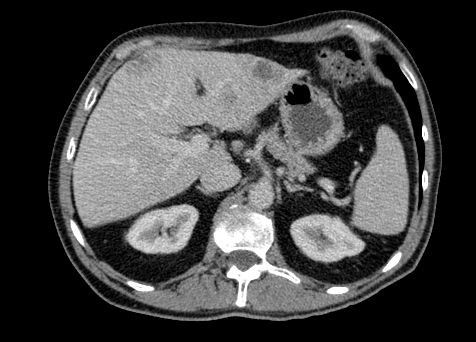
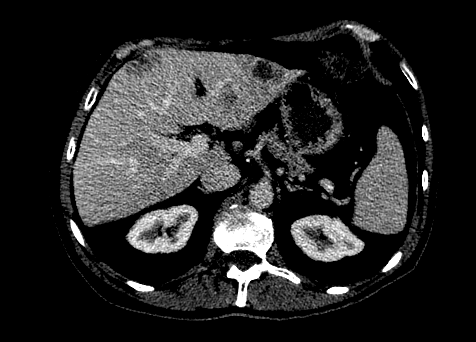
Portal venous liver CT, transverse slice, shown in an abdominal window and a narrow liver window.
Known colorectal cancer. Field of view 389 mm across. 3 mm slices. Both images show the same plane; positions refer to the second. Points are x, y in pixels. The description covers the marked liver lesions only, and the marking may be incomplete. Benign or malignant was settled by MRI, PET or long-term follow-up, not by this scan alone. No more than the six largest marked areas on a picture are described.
Description: This slice shows three marked liver lesions. (1) Heterogeneous lesion, 3.5 x 2.6 cm, in the left liver lobe, subcapsular, at (267, 73). (2) Heterogeneous lesion, 2.9 x 1.5 cm, mostly 50 to 85 HU, in the liver, at (141, 64). (3) 1.2 x 0.9 cm hypoattenuating lesion in the left liver lobe, with the slice passing through its superior margin, at (230, 99). Lesion 1 measures mostly 30 to 70 HU, relative to about 90 HU in the adjacent liver.
Summary: Multiple liver lesions, up to 3.5 cm here.
Outcome: On further imaging or long-term follow-up, all of them proved benign.